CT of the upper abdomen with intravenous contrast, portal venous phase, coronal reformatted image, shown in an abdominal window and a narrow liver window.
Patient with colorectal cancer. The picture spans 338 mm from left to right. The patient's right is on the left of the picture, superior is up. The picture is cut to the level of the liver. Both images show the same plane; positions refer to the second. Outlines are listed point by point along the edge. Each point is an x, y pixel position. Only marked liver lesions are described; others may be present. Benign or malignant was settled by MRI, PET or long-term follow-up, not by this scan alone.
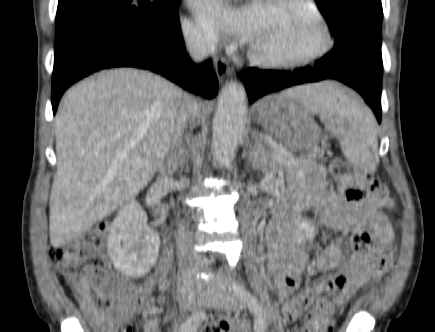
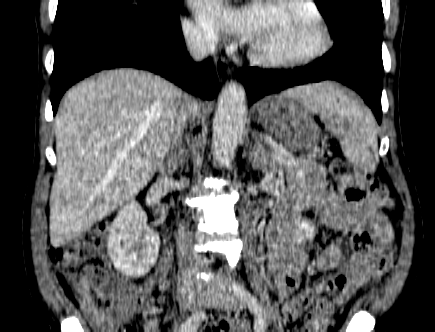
Liver: No focal liver lesion is marked on this plane.